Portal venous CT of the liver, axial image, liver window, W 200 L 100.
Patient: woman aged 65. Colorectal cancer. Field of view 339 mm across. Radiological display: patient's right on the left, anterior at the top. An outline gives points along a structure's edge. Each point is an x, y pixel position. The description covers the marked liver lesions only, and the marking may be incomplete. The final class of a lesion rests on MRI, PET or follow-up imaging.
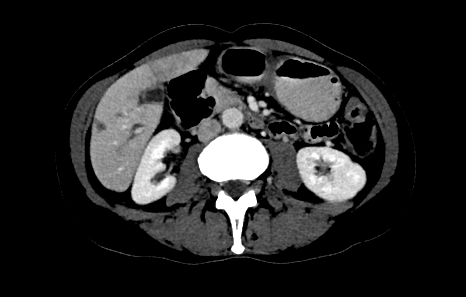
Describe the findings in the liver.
Oval hypoattenuating lesion in the right liver lobe, about 1.3 x 0.9 cm.
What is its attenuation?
It measures about 80 HU relative to about 120 HU in the background liver.
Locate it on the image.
Outline: 98,118 105,120 109,127 105,130 98,130 93,124 93,120.
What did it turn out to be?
Malignant lesion.